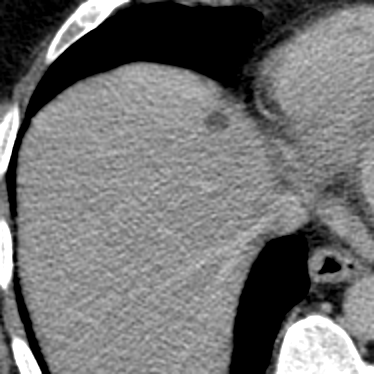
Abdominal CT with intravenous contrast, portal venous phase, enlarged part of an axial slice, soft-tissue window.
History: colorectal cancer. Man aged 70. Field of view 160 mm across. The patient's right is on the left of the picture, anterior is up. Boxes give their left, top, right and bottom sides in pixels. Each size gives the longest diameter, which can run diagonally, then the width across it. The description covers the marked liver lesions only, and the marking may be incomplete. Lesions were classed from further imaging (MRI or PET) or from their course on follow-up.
- Findings: A markedly hypoattenuating focal lesion is seen in the liver; it measures about 12 x 11 mm on this slice.
- Appearance: It has about 70 HU lower attenuation than the background liver (5 versus 75 HU). It is well defined.
- Position: left=200, top=108, right=229, bottom=135.
- Impression: Markedly hypoattenuating focal lesion in the liver, up to 12 mm here.
- Outcome: MRI, PET or follow-up imaging showed it to be benign.